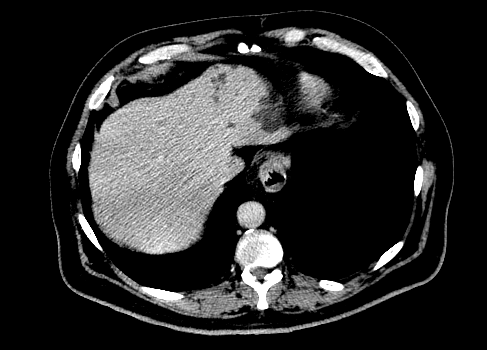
CT of the liver, three planes through one lesion, liver window, W 180 L 40.
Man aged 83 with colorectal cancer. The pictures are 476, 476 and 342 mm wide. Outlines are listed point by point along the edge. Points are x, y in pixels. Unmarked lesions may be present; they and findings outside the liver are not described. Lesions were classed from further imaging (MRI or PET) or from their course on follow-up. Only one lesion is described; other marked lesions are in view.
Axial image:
This slice shows a markedly hypoattenuating lesion of about 4.0 x 2.8 cm in the left liver lobe, subcapsular. It measures about 5 HU relative to about 65 HU in the background liver. It is well defined. Its outline runs through 259,96 271,97 278,106 281,114 280,127 277,130 268,135 261,131 259,127 259,122 254,117 252,112 254,109 259,106 258,105 258,97.
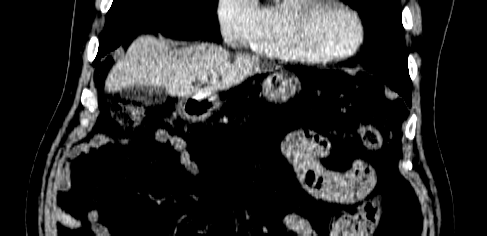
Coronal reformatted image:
2.9 x 1.1 cm. Outline: 255,61 270,61 271,63 280,64 276,64 274,69 266,69 265,71 258,71 255,67 251,66 252,64 255,63.
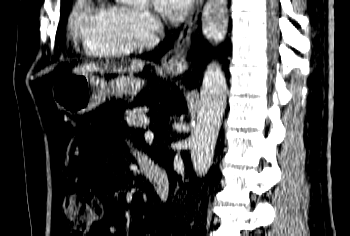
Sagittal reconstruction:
3.8 x 1.2 cm. Its edge follows 96,61 129,61 131,64 133,64 130,65 130,69 123,69 122,68 121,69 114,69 113,71 103,71 102,69 99,69 98,67 95,66.
Impression: Over all slices, the lesion is 3.0 x 4.1 x 1.0 cm in extent (transverse x anteroposterior x craniocaudal), about 5 mL.
Outcome: It was classed as benign on MRI, PET or follow-up.